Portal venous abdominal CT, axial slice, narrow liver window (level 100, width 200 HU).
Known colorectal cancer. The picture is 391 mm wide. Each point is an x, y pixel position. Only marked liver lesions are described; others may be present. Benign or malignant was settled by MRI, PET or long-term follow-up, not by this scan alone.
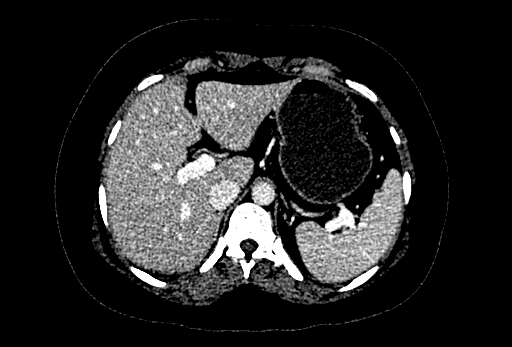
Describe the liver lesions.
A hypoattenuating focal lesion is seen in the liver; it measures about 0.6 x 0.4 cm on this slice. This is a slice through the inferior margin of the lesion.
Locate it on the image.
Location on the image: (179, 82).
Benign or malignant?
Benign.